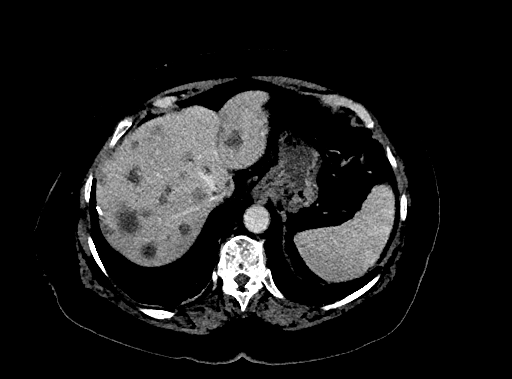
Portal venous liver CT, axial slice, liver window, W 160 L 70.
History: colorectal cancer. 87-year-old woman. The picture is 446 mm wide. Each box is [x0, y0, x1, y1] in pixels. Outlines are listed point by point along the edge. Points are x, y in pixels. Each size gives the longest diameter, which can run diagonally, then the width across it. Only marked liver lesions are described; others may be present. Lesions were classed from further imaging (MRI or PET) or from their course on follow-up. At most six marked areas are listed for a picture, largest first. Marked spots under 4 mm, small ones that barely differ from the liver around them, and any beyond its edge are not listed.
- Findings: Numerous liver lesions are marked on this slice. (1) Hypoattenuating lesion, 2.7 x 2.2 cm, in the right lobe, within [117, 206, 140, 234]. (2) Rounded hypoattenuating focal lesion, 1.6 x 1.6 cm, about 40 HU, in the left hepatic lobe, within [224, 131, 242, 149]. (3) Round hypoattenuating lesion, 1.5 x 1.4 cm, about 25 HU, in the right lobe, within [141, 244, 156, 259]. (4) 1.5 x 1.2 cm hypoattenuating lesion in the right lobe, about 35 HU, within [127, 167, 140, 183]. (5) 1.7 x 0.6 cm hypoattenuating lesion in the right liver lobe, about 45 HU, outline 167,187 170,187 172,190 169,194 165,196 166,202 163,204 160,202 160,198 165,194 164,190. (6) 1.2 x 0.8 cm ovoid hypoattenuating focal lesion in the right lobe, subcapsular, about 60 HU, within [98, 173, 106, 186].
- Appearance: Lesion 1 has about 45 HU lower attenuation than the background liver (30 versus 75 HU).
- Impression: Multiple liver lesions in both lobes, up to 2.7 cm here. All are hypoattenuating to the liver.
- Outcome: All of them were malignant.